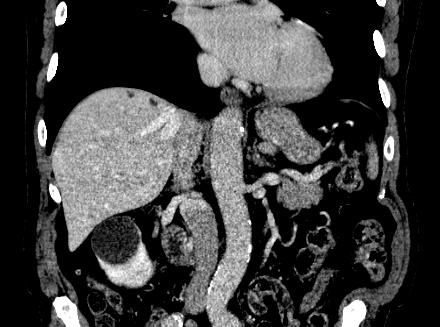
CT abdomen, portal venous phase, coronal reformat, liver window, W 180 L 120.
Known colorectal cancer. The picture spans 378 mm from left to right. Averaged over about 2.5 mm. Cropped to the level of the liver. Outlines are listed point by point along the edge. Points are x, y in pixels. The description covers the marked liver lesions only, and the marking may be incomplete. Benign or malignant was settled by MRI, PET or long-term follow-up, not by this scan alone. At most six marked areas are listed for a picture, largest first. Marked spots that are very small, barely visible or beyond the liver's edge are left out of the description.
Description: This plane shows at least two marked liver lesions. (1) 10 by 8 mm hypoattenuating focal lesion in the right liver lobe, subcapsular, outline 151,95 154,95 155,97 157,97 158,99 157,105 150,104 149,97. (2) Hypoattenuating lesion, 7 by 5 mm, in the right liver lobe, outline 127,91 132,91 132,97 128,96. Lesion 2 is too small to characterize on this CT alone. Lesion 1 measures about 85 HU relative to about 150 HU in the background liver. It is well defined.
IMPRESSION: Multiple liver lesions in the right lobe, up to 10 mm here.
Final classification: Both were benign.